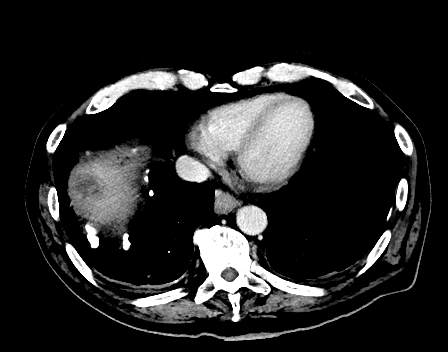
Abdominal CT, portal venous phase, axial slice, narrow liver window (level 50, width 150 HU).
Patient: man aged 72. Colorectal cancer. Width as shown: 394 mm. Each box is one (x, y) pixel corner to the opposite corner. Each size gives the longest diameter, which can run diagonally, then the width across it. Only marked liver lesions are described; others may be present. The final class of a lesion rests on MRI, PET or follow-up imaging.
- Findings: There is a hypoattenuating lesion in the right liver lobe, near the hepatic dome, measuring about 29 by 24 mm. This is a slice through the superior margin of the lesion.
- Appearance: It has about 20 HU lower attenuation than the background liver (40 versus 60 HU).
- Position: (76, 170) to (106, 199).
- Impression: Hypoattenuating lesion of 29 mm in the right liver lobe.
- Outcome: Malignant lesion.